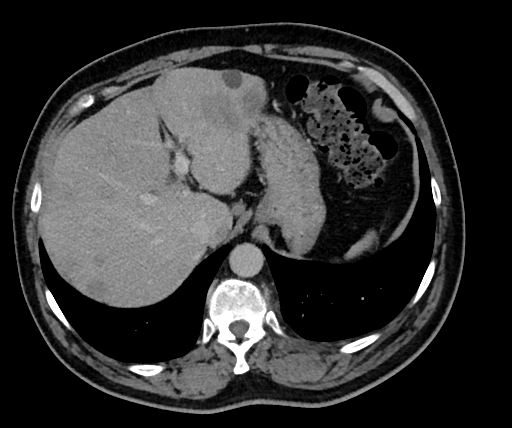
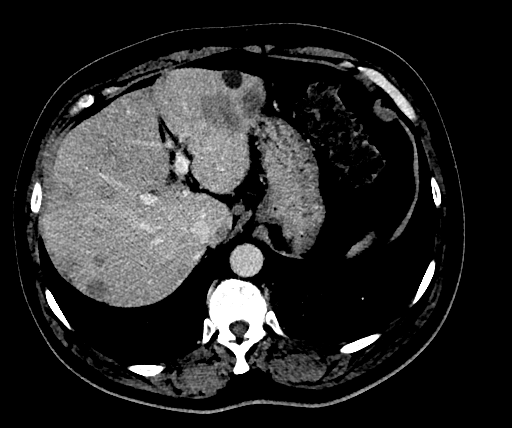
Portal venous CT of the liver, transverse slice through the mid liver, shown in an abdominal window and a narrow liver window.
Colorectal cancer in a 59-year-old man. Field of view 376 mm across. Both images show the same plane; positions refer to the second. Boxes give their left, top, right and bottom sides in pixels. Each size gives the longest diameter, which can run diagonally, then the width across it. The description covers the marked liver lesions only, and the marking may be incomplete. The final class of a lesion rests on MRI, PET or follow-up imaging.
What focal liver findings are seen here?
Seven marked liver lesions are seen on this slice.
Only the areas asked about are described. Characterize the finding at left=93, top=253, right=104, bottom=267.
Hypoattenuating lesion in the right liver lobe, posteriorly, about 11 x 8 mm. Its attenuation is about 60 HU; the background liver is about 80 HU. It proved to be malignant.
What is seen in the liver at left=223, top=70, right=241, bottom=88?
Rounded markedly hypoattenuating focal lesion in the left lobe, subcapsular, about 15 x 14 mm. It has about 65 HU lower attenuation than the background liver (10 versus 75 HU). Its margin is well defined. It proved to be benign.
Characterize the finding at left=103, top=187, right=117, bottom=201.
Rounded mildly hypoattenuating lesion in the right hepatic lobe, about 11 x 10 mm. Its attenuation is about 70 HU; the background liver is about 85 HU. It was classed as malignant.